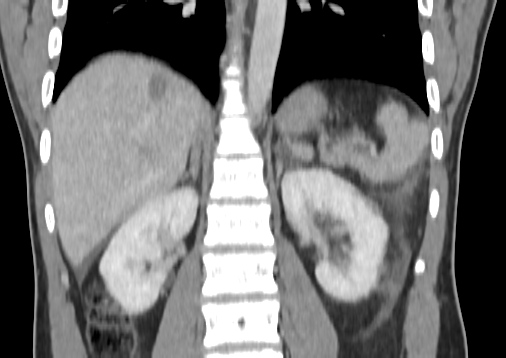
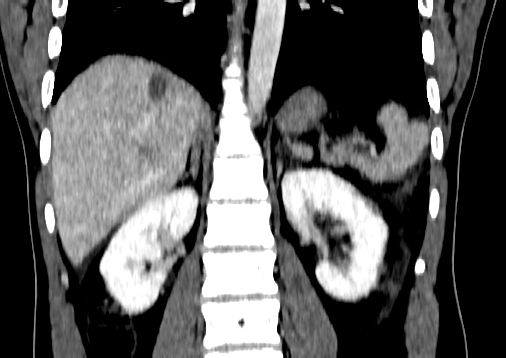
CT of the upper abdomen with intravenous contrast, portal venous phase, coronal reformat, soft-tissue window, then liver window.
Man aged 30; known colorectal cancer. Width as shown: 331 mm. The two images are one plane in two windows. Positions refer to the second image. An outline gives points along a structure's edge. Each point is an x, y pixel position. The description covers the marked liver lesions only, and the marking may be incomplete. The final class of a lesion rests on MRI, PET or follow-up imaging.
FINDINGS: Two focal liver lesions are marked on this plane. (1) Oval hypoattenuating lesion, 20 x 15 mm, in the right lobe, outline 155,70 161,70 161,72 165,73 167,78 170,79 170,88 168,89 167,94 165,97 158,97 157,100 149,94 149,79. (2) Hypoattenuating lesion, 12 x 11 mm, about 75 HU, in the right liver lobe, outline 139,144 153,144 153,158 141,158 138,152. Lesion 1 has about 55 HU lower attenuation than the background liver (45 versus 100 HU).
Impression: Two liver lesions in the right lobe, the larger 20 mm on this plane.
Outcome: MRI, PET or follow-up imaging showed both to be benign.